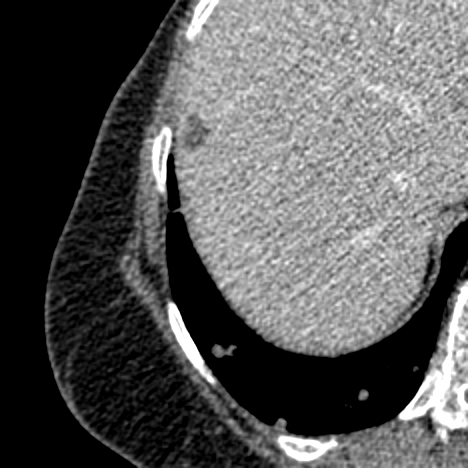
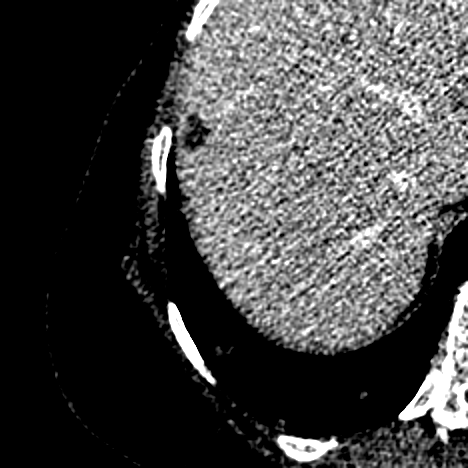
CT of the liver, portal venous phase, enlarged part of an axial slice through the superior part of the liver, shown in an abdominal window and a narrow liver window.
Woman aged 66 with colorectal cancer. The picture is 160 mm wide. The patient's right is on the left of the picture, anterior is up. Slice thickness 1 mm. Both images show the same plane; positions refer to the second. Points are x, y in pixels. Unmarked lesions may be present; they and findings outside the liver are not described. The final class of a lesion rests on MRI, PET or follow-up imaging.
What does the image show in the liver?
There is a hypoattenuating lesion in the right liver lobe, measuring about 14 by 11 mm.
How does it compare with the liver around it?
It measures about 25 HU relative to about 105 HU in the background liver. Its margin is well defined.
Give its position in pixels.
It lies at (194, 133).
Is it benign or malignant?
Benign.